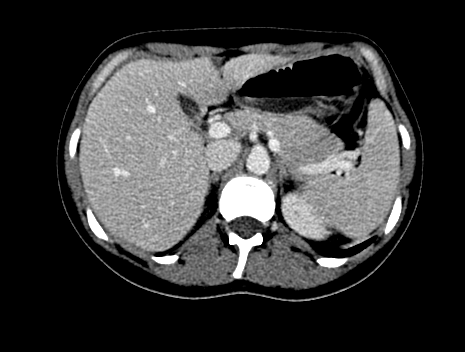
CT of the upper abdomen with intravenous contrast, portal venous phase, transverse slice, liver window, W 200 L 80.
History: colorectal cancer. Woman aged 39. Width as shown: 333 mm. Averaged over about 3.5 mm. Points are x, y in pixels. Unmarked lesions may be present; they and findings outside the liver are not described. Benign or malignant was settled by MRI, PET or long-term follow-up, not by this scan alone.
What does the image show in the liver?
Hypoattenuating lesion in the left liver lobe, about 8 mm.
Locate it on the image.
It lies at (216, 61).
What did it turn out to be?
MRI, PET or follow-up imaging showed it to be benign.